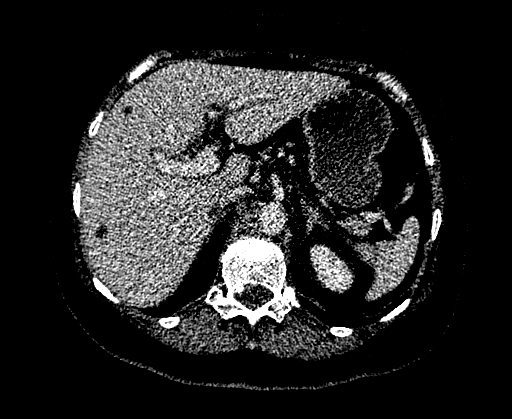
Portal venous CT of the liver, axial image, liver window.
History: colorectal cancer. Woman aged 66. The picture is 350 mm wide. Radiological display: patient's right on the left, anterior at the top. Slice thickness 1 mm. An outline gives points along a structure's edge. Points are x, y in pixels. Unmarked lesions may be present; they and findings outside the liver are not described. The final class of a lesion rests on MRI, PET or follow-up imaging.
Two marked liver lesions are seen on this slice. (1) 1.1 x 1.0 cm hypoattenuating focal lesion in the right hepatic lobe, outline (102, 223) (106, 225) (108, 231) (108, 234) (104, 238) (98, 237) (94, 232) (97, 225). (2) 0.9 cm hypoattenuating focal lesion in the right lobe, anteriorly, outline (127, 104) (131, 105) (133, 109) (129, 115) (124, 115) (122, 108). Lesion 2 is too small to characterize on this CT alone. Lesion 1's attenuation is about 15 HU; the background liver is about 95 HU. It is well circumscribed. Both proved benign.